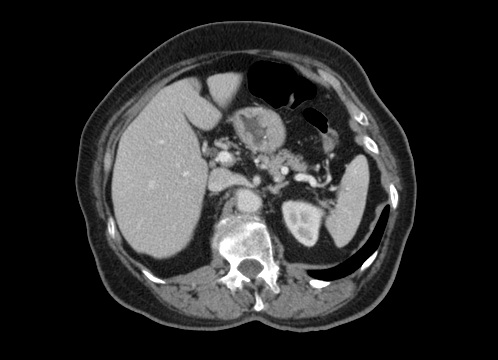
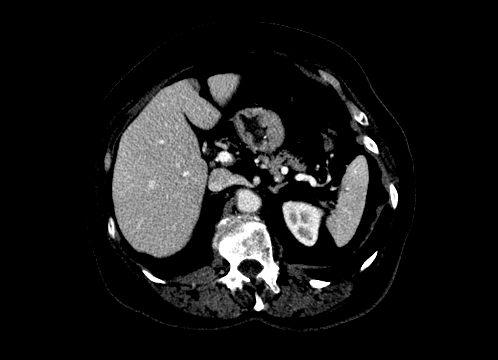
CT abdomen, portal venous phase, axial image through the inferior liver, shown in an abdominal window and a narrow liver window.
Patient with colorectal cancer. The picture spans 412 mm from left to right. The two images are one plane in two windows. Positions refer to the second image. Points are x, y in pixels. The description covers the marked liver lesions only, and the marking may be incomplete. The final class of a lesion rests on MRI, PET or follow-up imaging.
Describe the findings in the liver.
Oval hypoattenuating lesion in the left lobe, subcapsular, about 12 by 6 mm.
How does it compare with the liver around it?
It has about 35 HU lower attenuation than the background liver (80 versus 115 HU).
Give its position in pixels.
Position: (192, 82).
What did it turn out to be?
On further imaging or long-term follow-up, it proved benign.